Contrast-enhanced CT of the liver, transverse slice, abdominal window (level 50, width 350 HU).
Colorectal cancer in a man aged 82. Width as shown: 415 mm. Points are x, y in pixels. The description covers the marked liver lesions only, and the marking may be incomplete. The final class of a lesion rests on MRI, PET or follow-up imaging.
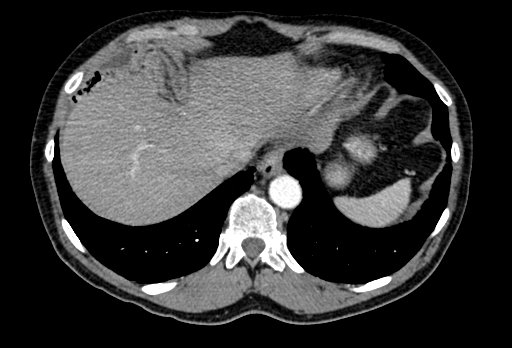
No liver lesion is outlined on this slice.